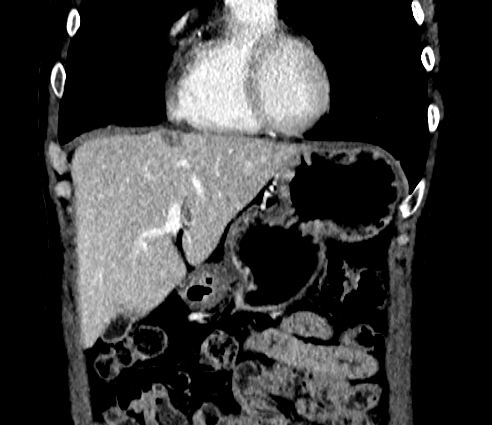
Portal venous CT of the liver, coronal reformatted image, liver window.
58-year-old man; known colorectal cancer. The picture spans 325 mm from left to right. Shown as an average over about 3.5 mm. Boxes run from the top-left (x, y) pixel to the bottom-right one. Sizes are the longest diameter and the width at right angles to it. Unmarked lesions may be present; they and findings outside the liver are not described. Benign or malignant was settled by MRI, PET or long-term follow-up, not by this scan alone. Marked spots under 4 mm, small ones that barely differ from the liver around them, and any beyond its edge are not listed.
Description: Ovoid hypoattenuating focal lesion in the liver, about 18 x 11 mm. Its attenuation is about 75 HU; the background liver is about 105 HU. Its bounding box is (159, 131) to (185, 146).
Impression: Ovoid hypoattenuating focal lesion in the liver, up to 18 mm here.
Result of further work-up: Malignant.